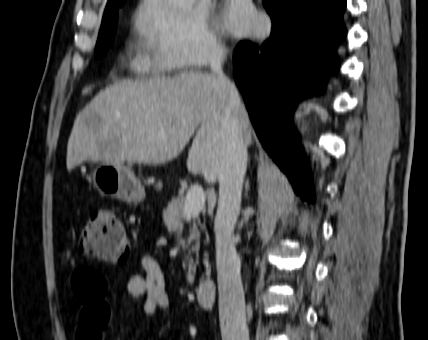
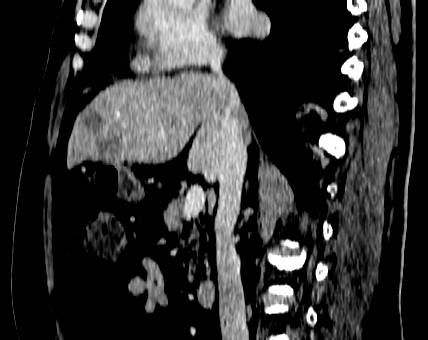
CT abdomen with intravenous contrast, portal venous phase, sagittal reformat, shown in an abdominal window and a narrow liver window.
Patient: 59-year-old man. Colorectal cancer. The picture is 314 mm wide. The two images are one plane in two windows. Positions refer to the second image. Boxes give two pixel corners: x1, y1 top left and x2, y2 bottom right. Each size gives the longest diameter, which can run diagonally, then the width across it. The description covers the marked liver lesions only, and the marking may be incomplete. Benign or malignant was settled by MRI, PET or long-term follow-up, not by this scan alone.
Description: Two focal liver lesions are marked on this plane. (1) Hypoattenuating focal lesion, 18 by 15 mm, in the left hepatic lobe, within x1=79 y1=112 x2=102 y2=130. (2) Hypoattenuating focal lesion, 18 by 13 mm, in the left liver lobe, with the plane passing through its right margin, within x1=95 y1=139 x2=119 y2=154. Lesion 1 measures about 50 HU relative to about 75 HU in the background liver.
IMPRESSION: Two liver lesions in the left lobe, the larger 18 mm on this plane.
Final class: Both were malignant.